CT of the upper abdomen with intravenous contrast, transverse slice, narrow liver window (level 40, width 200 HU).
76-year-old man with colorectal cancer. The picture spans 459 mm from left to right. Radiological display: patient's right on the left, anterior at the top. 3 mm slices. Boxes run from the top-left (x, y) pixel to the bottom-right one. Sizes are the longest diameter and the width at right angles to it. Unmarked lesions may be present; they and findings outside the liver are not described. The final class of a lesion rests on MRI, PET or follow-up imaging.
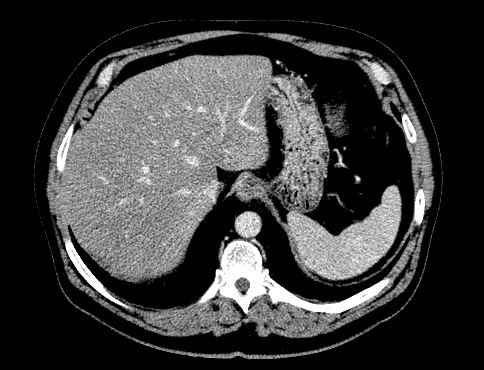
Liver: No liver lesion is outlined on this slice.